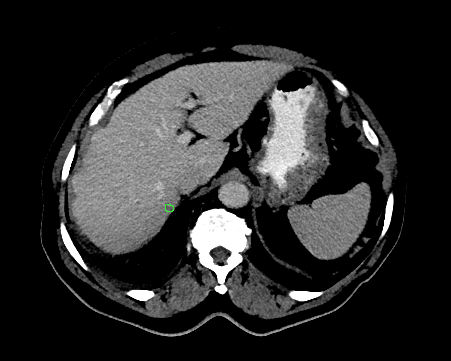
CT abdomen, portal venous phase, axial image through the mid liver, liver window, W 180 L 80.
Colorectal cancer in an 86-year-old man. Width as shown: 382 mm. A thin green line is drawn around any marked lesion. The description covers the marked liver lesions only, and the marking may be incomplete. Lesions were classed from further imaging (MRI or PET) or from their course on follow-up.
Liver: This slice shows a mildly hypoattenuating lesion of about 0.5 x 0.3 cm in the right lobe. It is too small to characterize.
Impression: Mildly hypoattenuating lesion in the right lobe, 0.5 cm on this slice.
Outcome: On further imaging or long-term follow-up, it proved benign.